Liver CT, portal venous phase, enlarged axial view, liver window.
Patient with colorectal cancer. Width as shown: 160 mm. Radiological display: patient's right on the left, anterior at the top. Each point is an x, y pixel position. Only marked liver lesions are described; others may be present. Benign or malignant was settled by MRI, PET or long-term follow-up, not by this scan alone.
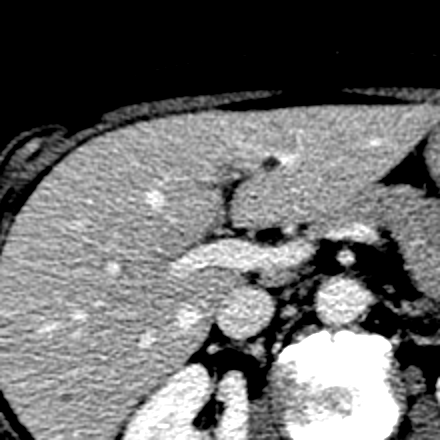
- Findings: Two focal liver lesions are marked on this slice. (1) Hypoattenuating lesion, 0.7 cm, in the liver, at (271, 165). (2) Hypoattenuating lesion, 0.5 cm, in the right lobe, posteriorly, at (65, 398).
- Appearance: They are too small to characterize.
- Impression: Two liver lesions, the larger 0.7 cm on this slice.
- Outcome: Both were classed as benign on MRI, PET or follow-up.